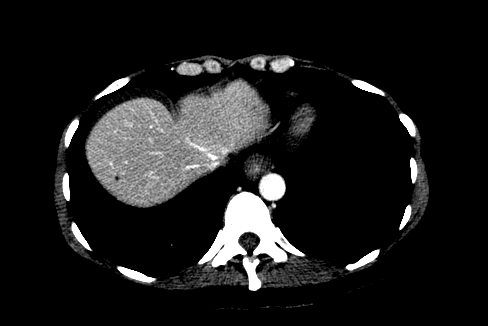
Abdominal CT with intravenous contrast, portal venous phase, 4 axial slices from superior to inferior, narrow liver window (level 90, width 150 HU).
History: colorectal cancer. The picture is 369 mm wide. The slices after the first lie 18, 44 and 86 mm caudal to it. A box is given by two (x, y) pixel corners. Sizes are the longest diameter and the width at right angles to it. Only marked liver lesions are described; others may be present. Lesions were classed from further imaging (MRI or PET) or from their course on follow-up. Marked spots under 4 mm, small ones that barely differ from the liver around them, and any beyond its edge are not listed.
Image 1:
A hypoattenuating focal lesion is seen in the right liver lobe, near the hepatic dome; it measures about 0.4 cm on this slice. It is under 1 cm, too small to characterize on CT. It lies within (115, 176)-(119, 181). MRI, PET or follow-up imaging showed it to be benign.
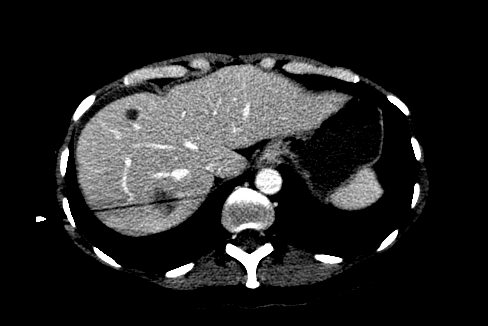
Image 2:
This slice shows two marked liver lesions. (1) Heterogeneous lesion, 2.1 x 1.7 cm, in the right liver lobe, within (152, 190)-(179, 214). (2) Hypoattenuating lesion, 1.1 x 0.9 cm, about 35 HU, in the right liver lobe, anteriorly, within (125, 109)-(138, 120). Lesion 1 measures mostly 35 to 60 HU, relative to about 95 HU in the background liver. Lesion 1 was malignant; lesion 2 was benign.
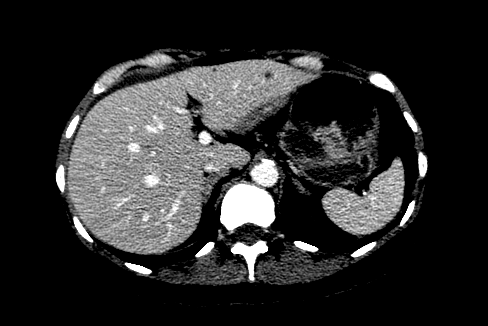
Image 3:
Hypoattenuating lesion in the left liver lobe, about 0.8 cm. It is too small to characterize on this CT alone. Position: (264, 71)-(274, 80). It proved benign.
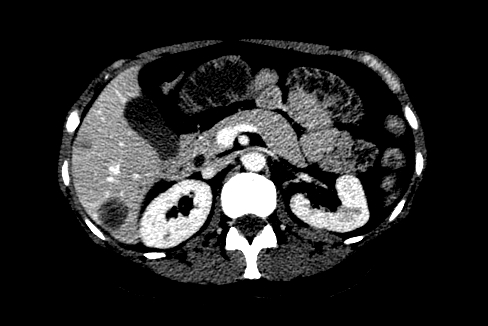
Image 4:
A hypoattenuating focal lesion is seen in the right lobe, posteriorly; it measures about 2.6 x 2.4 cm on this slice. Its attenuation is about 45 HU; the background liver is about 105 HU. Position: (99, 199)-(129, 231). It was classed as malignant.
Conclusion: These slices show five marked liver lesions in both lobes. Over all slices, the largest is 2.3 x 2.7 x 2.6 cm in extent (transverse x anteroposterior x craniocaudal), about 7.1 mL.
Outcome: Of these, two were classed as malignant and three as benign.